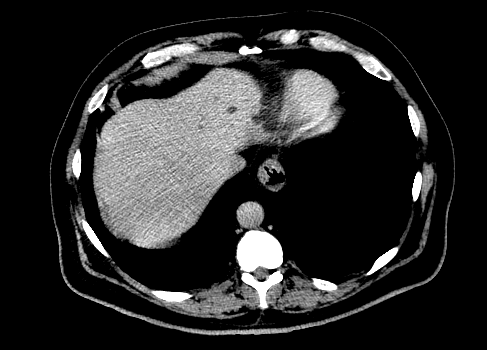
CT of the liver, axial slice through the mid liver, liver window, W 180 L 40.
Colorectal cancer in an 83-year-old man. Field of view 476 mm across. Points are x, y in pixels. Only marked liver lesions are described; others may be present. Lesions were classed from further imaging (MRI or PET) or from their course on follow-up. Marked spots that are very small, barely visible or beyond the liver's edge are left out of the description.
Liver: This slice shows at least three marked liver lesions. (1) Hypoattenuating lesion, 10 by 9 mm, in the left hepatic lobe, at (231, 109). (2) 7 mm hypoattenuating lesion in the liver, at (199, 127). (3) 7 mm hypoattenuating lesion in the liver, with the slice passing through its superior margin, at (216, 98). Lesion 2 is under 1 cm, too small to characterize on CT.
Summary: Multiple liver lesions, up to 10 mm here. All are hypoattenuating to the liver.
Outcome: MRI, PET or follow-up imaging showed all of them to be benign.